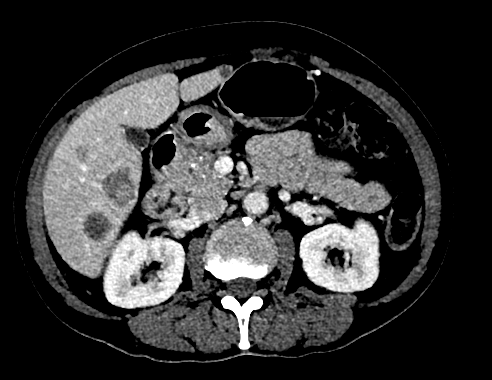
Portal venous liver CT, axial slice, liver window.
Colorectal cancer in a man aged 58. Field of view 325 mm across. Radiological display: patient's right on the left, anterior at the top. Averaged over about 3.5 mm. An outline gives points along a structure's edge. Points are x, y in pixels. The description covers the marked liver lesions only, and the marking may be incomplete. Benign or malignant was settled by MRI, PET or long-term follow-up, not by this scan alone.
Description: Four marked liver lesions are seen on this slice. (1) Round heterogeneous lesion, 2.8 x 2.5 cm, in the right liver lobe, outline 121,166 126,166 131,169 131,174 136,182 136,191 132,199 129,199 126,204 123,206 116,206 112,205 108,198 99,190 99,185 104,174 108,170 113,167. (2) 2.2 x 2.1 cm rounded hypoattenuating focal lesion in the right liver lobe, outline 92,209 100,209 112,220 112,231 107,238 102,241 92,241 86,238 81,230 81,222 83,218. (3) Round hypoattenuating lesion, 1.2 x 1.1 cm, in the right hepatic lobe, outline 80,143 90,149 90,156 85,160 75,157 76,146. (4) Hypoattenuating lesion, 0.9 cm, in the left liver lobe, subcapsular, outline 226,64 230,65 231,71 230,74 223,76 219,72 219,67. Lesion 4 is under 1 cm, too small to characterize on CT. Lesion 1 measures mostly 60 to 80 HU, relative to about 105 HU in the background liver.
Impression: Four liver lesions in both lobes, the largest 2.8 cm on this slice.
Outcome: All of them were malignant.